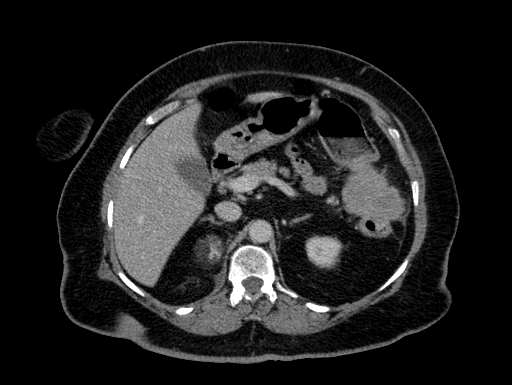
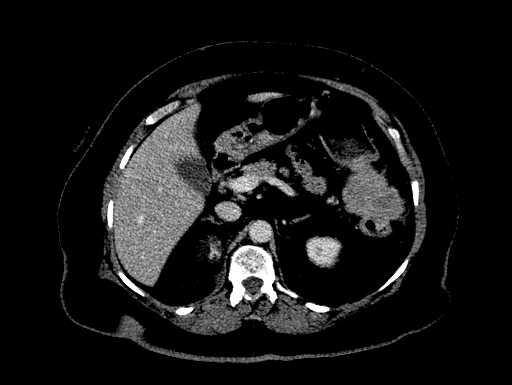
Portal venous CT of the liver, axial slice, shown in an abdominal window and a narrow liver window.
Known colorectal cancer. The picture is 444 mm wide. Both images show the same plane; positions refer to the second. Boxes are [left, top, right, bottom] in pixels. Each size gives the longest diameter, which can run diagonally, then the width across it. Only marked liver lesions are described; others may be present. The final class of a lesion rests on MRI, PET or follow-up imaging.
No liver lesion was outlined on this slice. Liver attenuation is about 80 HU.